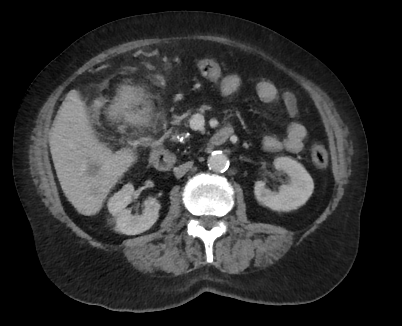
CT abdomen, portal venous phase, axial, coronal and sagittal views through a lesion, abdominal window (level 50, width 400 HU).
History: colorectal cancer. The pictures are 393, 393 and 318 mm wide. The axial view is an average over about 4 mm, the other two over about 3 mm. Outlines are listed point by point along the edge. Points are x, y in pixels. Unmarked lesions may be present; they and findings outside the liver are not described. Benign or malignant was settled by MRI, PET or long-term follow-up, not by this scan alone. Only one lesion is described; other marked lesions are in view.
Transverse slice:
There is a hypoattenuating focal lesion in the right liver lobe, measuring about 19 by 16 mm. It measures about 40 HU relative to about 85 HU in the background liver. Outline: (93, 160) (96, 160) (101, 165) (101, 169) (96, 177) (85, 176) (84, 175) (85, 167) (89, 162) (94, 162) (95, 161).
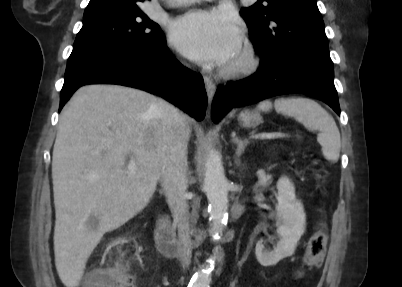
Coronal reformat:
19 by 16 mm. Outline: (89, 214) (99, 214) (101, 218) (100, 225) (97, 228) (96, 231) (89, 231) (85, 226) (85, 220).
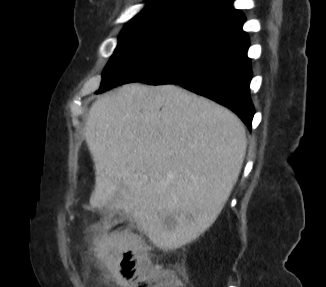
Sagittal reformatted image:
18 by 16 mm. Its edge follows (164, 214) (174, 214) (175, 215) (177, 220) (177, 225) (172, 231) (168, 231) (162, 225) (162, 218).
Conclusion: Over all its slices, the lesion spans 18 mm transverse, 18 mm anteroposterior and 18 mm craniocaudal, volume about 2.5 mL.
Outcome: It was classed as benign on MRI, PET or follow-up.